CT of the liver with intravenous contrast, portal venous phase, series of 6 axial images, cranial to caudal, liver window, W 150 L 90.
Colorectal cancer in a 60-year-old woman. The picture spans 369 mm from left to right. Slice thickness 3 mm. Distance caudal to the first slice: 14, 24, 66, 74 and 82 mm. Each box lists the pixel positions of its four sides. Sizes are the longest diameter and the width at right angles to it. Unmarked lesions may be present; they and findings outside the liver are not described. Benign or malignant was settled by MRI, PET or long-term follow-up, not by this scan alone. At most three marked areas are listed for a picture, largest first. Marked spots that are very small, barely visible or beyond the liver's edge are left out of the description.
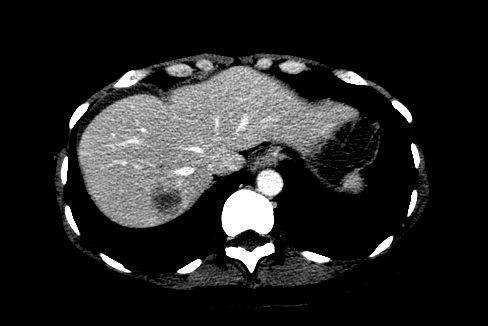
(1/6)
Hypoattenuating lesion in the right lobe, about 2.4 x 2.0 cm. It has about 45 HU lower attenuation than the background liver (55 versus 100 HU). Location on the image: left=152, top=188, right=182, bottom=214. It proved malignant.
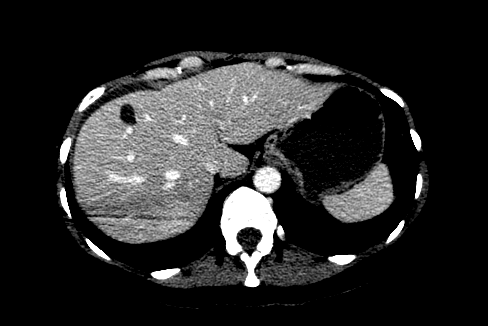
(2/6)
There is a markedly hypoattenuating lesion in the right hepatic lobe, anteriorly, measuring about 1.8 x 1.3 cm. It has about 95 HU lower attenuation than the background liver (15 versus 110 HU). It is well defined. It lies within left=120, top=104, right=136, bottom=125. It was classed as benign.
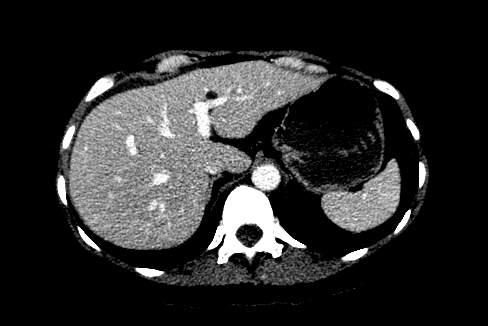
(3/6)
This slice shows a hypoattenuating lesion of about 0.9 cm in the liver. It is too small to characterize. Its bounding box is left=206, top=91, right=218, bottom=100. On further imaging or long-term follow-up, it proved benign.
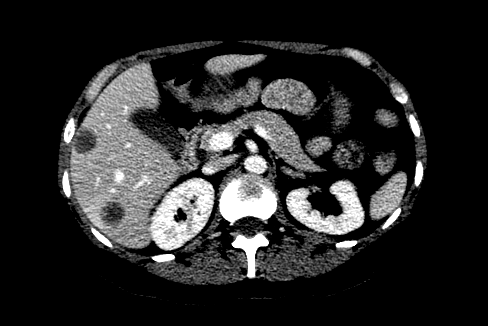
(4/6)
Two marked liver lesions are seen on this slice. (1) 2.0 x 1.7 cm rounded hypoattenuating lesion in the right hepatic lobe, within left=74, top=128, right=97, bottom=154. (2) Hypoattenuating lesion, 1.9 x 1.7 cm, about 50 HU, in the right liver lobe, posteriorly, within left=102, top=202, right=124, bottom=225. Lesion 1 measures about 55 HU relative to about 105 HU in the background liver. Both proved to be malignant.
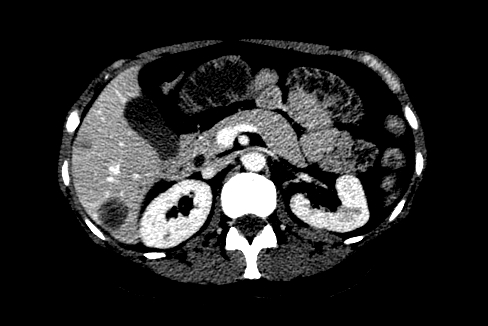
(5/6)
Hypoattenuating lesion in the right hepatic lobe, posteriorly, about 2.6 x 2.4 cm. Its attenuation is about 45 HU; the background liver is about 105 HU. Location on the image: left=99, top=199, right=129, bottom=231. It proved to be malignant.
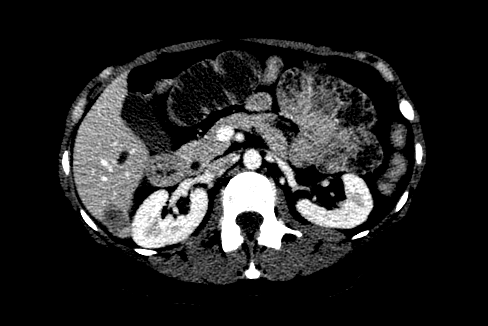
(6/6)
Two marked liver lesions are seen on this slice. (1) Ovoid hypoattenuating focal lesion, 1.8 x 1.4 cm, in the right hepatic lobe, inferiorly, posteriorly, within left=105, top=207, right=123, bottom=228. (2) Hypoattenuating lesion, 1.2 x 0.8 cm, about 25 HU, in the right liver lobe, in its inferior part, within left=118, top=151, right=129, bottom=164. Lesion 1's attenuation is about 60 HU; the background liver is about 100 HU. Lesion 1 was malignant; lesion 2 was benign.
IMPRESSION: Six marked liver lesions are seen on these slices. Over all slices, the largest is 2.3 x 2.7 x 2.6 cm in extent (transverse x anteroposterior x craniocaudal), about 7.1 mL.
Outcome: Of these, three were classed as malignant and three as benign.